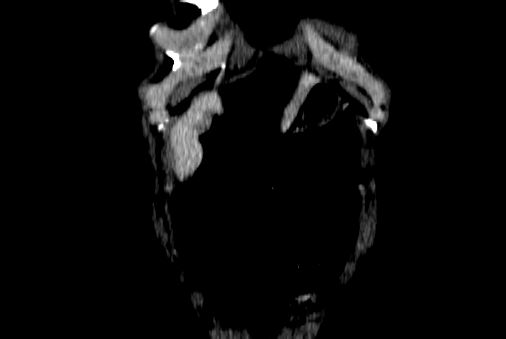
CT of the liver with intravenous contrast, portal venous phase, coronal reformat, liver window, W 180 L 100.
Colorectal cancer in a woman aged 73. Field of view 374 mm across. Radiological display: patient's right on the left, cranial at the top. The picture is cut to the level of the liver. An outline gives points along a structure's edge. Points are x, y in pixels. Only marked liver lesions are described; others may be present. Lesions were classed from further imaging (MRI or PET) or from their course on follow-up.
- Findings: Hypoattenuating lesion in the left lobe, about 8 mm.
- Appearance: It is too small to characterize on this CT alone.
- Position: Its edge follows (202, 111) (210, 111) (212, 115) (210, 115) (209, 118) (202, 118).
- Impression: Hypoattenuating lesion in the left lobe, up to 8 mm here.
- Outcome: On further imaging or long-term follow-up, it proved benign.